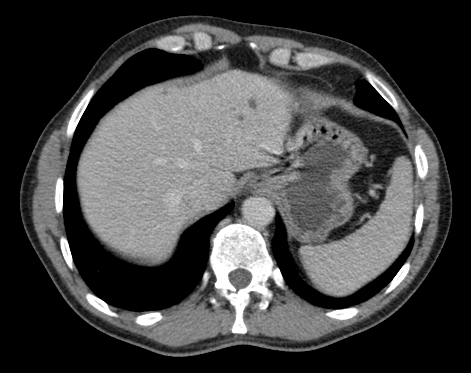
CT abdomen with intravenous contrast, portal venous phase, series of 6 axial images, cranial to caudal, soft-tissue window.
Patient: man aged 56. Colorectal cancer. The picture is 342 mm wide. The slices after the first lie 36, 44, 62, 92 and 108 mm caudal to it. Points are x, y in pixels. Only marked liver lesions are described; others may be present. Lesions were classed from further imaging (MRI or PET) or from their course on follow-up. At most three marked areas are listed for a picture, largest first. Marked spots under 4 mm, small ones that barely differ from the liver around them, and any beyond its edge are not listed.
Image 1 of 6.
This slice shows two marked liver lesions. (1) 0.9 x 0.7 cm hypoattenuating lesion in the left liver lobe, at (252, 103). (2) 0.5 cm hypoattenuating lesion in the left liver lobe, at (240, 117). They are too small to characterize on this CT alone.
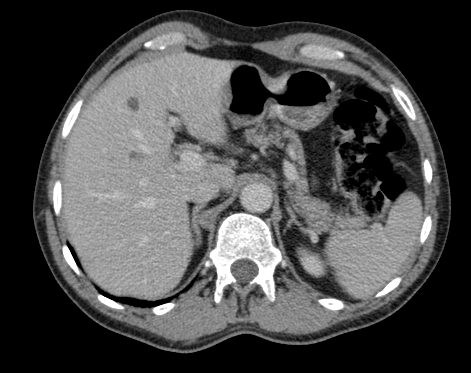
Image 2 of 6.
This slice shows two marked liver lesions. (1) Rounded hypoattenuating focal lesion, 1.2 x 1.0 cm, in the right lobe, anteriorly, at (133, 103). (2) Ovoid hypoattenuating focal lesion, 1.2 x 0.8 cm, in the right lobe, at (138, 156). Lesion 1 measures about 20 HU relative to about 105 HU in the background liver. Its margin is well defined.
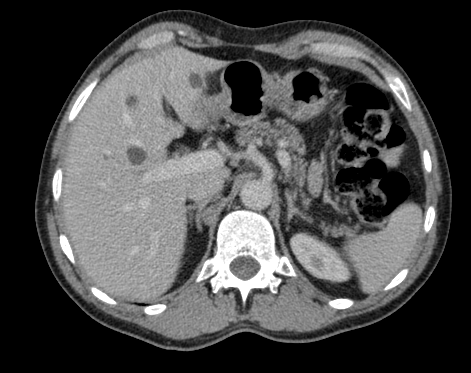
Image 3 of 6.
Four focal liver lesions are marked on this slice. (1) Rounded markedly hypoattenuating lesion, 1.5 x 1.3 cm, in the right hepatic lobe, at (137, 156). (2) Hypoattenuating lesion, 0.8 cm, in the right hepatic lobe, anteriorly, at (132, 101). (3) Hypoattenuating lesion, 0.8 cm, in the liver, at (195, 80). Lesion 3 is too small to characterize on this CT alone. Lesion 1's attenuation is about 5 HU; the background liver is about 95 HU. It is well circumscribed.
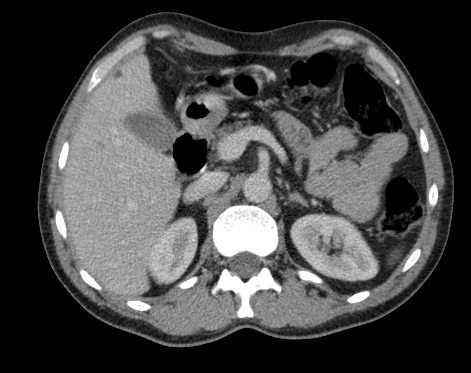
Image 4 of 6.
There is a hypoattenuating focal lesion in the right hepatic lobe, anteriorly, measuring about 0.8 cm. It is too small to characterize on this CT alone. Location on the image: (117, 74).
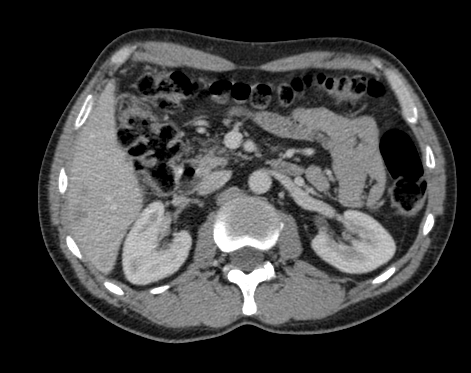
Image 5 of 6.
Hypoattenuating lesion in the right hepatic lobe, inferiorly, about 1.3 x 1.1 cm. It measures about 55 HU relative to about 90 HU in the background liver. Position: (78, 214).
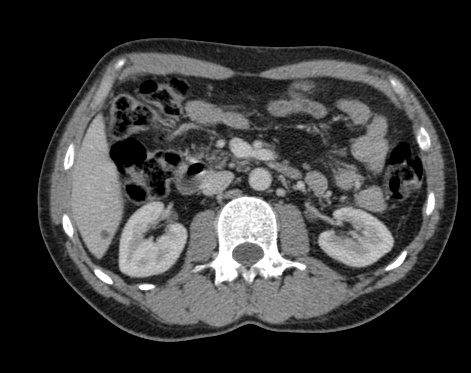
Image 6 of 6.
This slice shows a hypoattenuating focal lesion of about 0.8 cm in the right liver lobe, inferiorly, posteriorly. It is too small to characterize on this CT alone. Position: (105, 235).
Conclusion: Disseminated liver lesions, more than 15 in both lobes. Over all slices, the largest by volume is 1.5 x 1.4 x 1.6 cm in extent (transverse x anteroposterior x craniocaudal), about 1.8 mL.
Outcome: All of them were benign.